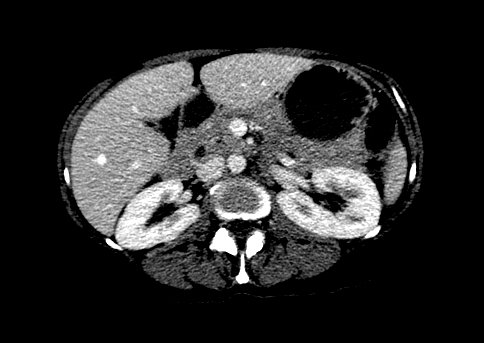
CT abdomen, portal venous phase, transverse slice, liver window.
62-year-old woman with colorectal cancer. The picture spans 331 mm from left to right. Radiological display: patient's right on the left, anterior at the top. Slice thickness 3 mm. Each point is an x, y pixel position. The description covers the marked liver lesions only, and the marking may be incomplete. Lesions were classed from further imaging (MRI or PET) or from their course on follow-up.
Findings: No liver lesion is outlined on this slice. Liver attenuation is about 120 HU.